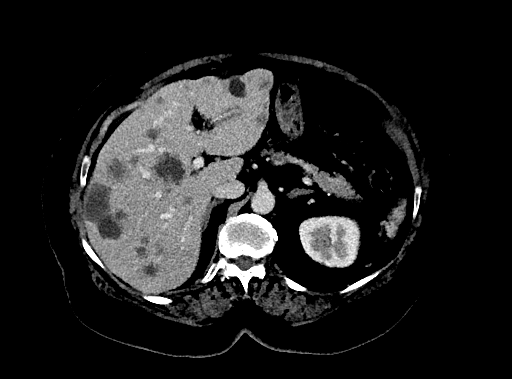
Liver CT, portal venous phase, transverse slice, liver window.
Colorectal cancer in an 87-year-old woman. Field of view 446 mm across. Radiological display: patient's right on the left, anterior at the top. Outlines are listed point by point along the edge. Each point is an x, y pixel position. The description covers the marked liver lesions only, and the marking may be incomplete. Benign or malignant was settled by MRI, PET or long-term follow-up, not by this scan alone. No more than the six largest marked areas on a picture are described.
This slice shows 11 marked areas in the liver. Areas 1 and 3 are parts of one outlined lesion. (1) Hypoattenuating mass, 52 x 33 mm, in the right liver lobe, outline 93,185 99,185 109,189 108,202 110,211 112,213 121,210 126,212 127,214 126,219 121,223 121,233 117,239 104,238 100,234 96,223 91,220 87,215 86,195 88,189. (2) Round hypoattenuating lesion, 29 x 26 mm, in the liver, outline 165,154 176,157 181,162 185,169 184,177 177,184 172,181 164,180 163,177 159,177 155,172 154,167 159,163. (3) 21 x 20 mm rounded hypoattenuating lesion in the right liver lobe, outline 114,159 124,161 129,167 129,176 122,182 113,182 108,178 107,166. (4) Rounded hypoattenuating lesion, 14 x 12 mm, in the right hepatic lobe, outline 151,263 158,268 158,271 155,276 148,277 143,272 143,268. (5) Hypoattenuating lesion, 12 x 10 mm, in the right lobe, outline 150,129 156,129 159,131 159,136 157,139 153,140 146,134 146,132. (6) Hypoattenuating lesion, 10 x 9 mm, in the right liver lobe, outline 141,246 144,247 146,250 145,256 139,256 137,253 138,248. Area 1 has about 50 HU lower attenuation than the background liver (30 versus 80 HU). Malignant: areas 1, 3, 4, 5 and 6. Benign: area 2.